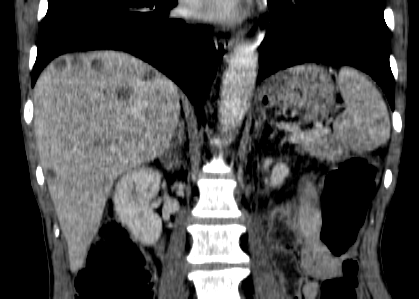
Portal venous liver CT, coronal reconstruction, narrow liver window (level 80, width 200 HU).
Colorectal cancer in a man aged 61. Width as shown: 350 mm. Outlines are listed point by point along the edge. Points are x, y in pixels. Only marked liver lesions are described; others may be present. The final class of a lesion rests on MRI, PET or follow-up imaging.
{"findings": "Six marked liver lesions are seen on this plane. (1) 16 x 15 mm hypoattenuating lesion in the right liver lobe, with the plane passing through its posterior margin, outline (123, 81) (127, 81) (127, 83) (130, 84) (132, 89) (131, 95) (127, 99) (121, 99) (120, 97) (116, 97) (115, 95) (115, 89) (117, 84) (122, 84). (2) Hypoattenuating focal lesion, 12 x 11 mm, in the right liver lobe, outline (93, 57) (100, 57) (100, 59) (103, 62) (103, 68) (99, 68) (98, 71) (97, 68) (92, 68) (91, 62). (3) Hypoattenuating focal lesion, 11 x 9 mm, in the right liver lobe, subcapsular, outline (58, 57) (64, 57) (65, 66) (63, 68) (57, 68) (56, 66) (56, 60) (58, 59). (4) Hypoattenuating lesion, 10 x 7 mm, in the right liver lobe, outline (46, 170) (55, 170) (56, 172) (55, 176) (47, 176). (5) 10 x 7 mm hypoattenuating focal lesion in the right hepatic lobe, with the plane passing through its anterior margin, outline (150, 69) (153, 72) (154, 76) (152, 76) (151, 78) (144, 78) (146, 72) (149, 72). (6) 5 mm hypoattenuating lesion in the right lobe, with the plane passing through its anterior margin, outline (75, 57) (78, 57) (78, 61) (75, 61).", "appearance": "Lesion 1 has about 40 HU lower attenuation than the background liver (50 versus 90 HU).", "impression": "Six liver lesions in the right lobe, the largest 16 mm on this plane. All are hypoattenuating to the liver.", "outcome": "All of them proved malignant."}